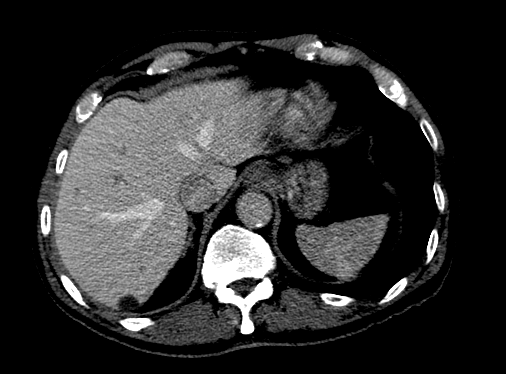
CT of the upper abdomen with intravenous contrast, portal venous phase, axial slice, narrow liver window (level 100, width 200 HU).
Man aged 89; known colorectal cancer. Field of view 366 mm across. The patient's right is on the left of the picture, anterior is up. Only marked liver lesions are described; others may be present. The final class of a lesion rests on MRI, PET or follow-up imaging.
There is a markedly hypoattenuating focal lesion in the right liver lobe, posteriorly, measuring about 16 x 13 mm. Its attenuation is about 10 HU; the background liver is about 105 HU. On further imaging or long-term follow-up, it proved benign.